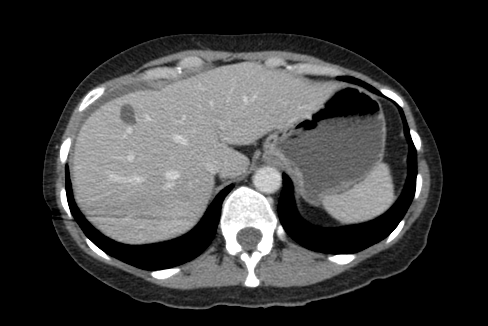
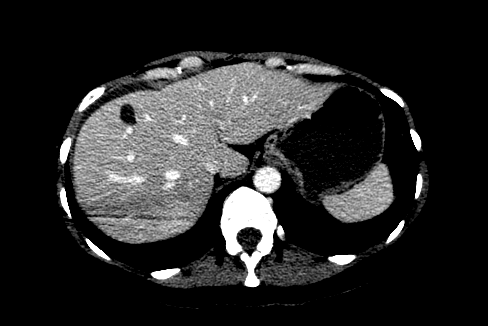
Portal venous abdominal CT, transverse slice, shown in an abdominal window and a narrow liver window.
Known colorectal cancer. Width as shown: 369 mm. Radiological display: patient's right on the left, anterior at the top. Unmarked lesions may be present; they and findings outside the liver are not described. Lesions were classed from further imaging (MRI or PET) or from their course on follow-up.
{"findings": "An ovoid markedly hypoattenuating lesion is seen in the right hepatic lobe, anteriorly; it measures about 18 x 13 mm on this slice.", "appearance": "Its attenuation is about 15 HU; the background liver is about 110 HU. It is well defined.", "impression": "Ovoid markedly hypoattenuating lesion in the right hepatic lobe, up to 18 mm here.", "outcome": "It proved benign."}